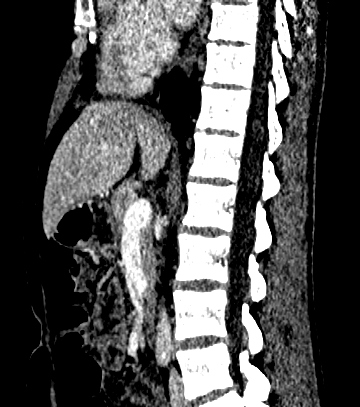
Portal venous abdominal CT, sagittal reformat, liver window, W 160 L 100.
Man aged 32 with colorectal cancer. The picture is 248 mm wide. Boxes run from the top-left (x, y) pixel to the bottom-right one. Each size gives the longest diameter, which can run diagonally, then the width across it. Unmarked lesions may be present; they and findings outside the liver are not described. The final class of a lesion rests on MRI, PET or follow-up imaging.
Description: No focal liver lesion is marked on this plane.